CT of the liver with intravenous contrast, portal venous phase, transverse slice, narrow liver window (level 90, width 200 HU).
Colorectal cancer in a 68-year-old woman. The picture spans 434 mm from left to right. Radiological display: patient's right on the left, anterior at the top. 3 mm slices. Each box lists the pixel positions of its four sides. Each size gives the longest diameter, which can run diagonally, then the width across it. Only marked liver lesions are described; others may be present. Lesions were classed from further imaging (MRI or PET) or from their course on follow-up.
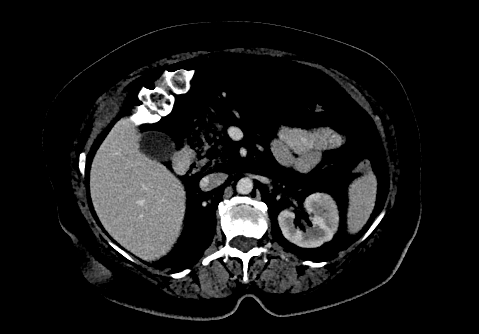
FINDINGS: No focal liver lesion is marked on this slice. The liver measures about 100 HU.